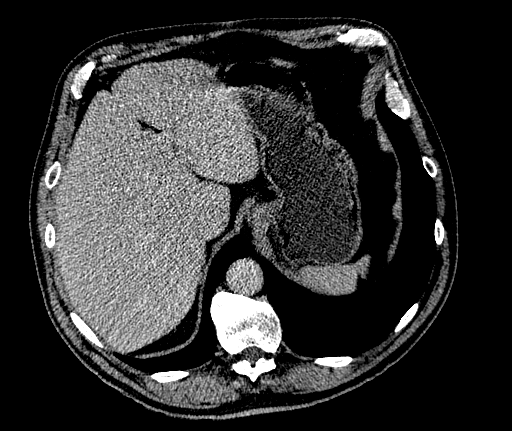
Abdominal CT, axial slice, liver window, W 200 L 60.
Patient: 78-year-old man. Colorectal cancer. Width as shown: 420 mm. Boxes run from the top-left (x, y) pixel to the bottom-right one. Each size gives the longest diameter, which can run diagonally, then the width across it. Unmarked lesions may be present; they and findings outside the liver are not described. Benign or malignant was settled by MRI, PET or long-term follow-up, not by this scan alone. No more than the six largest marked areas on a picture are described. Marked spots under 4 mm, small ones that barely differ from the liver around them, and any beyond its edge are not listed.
No liver lesion is outlined on this slice.